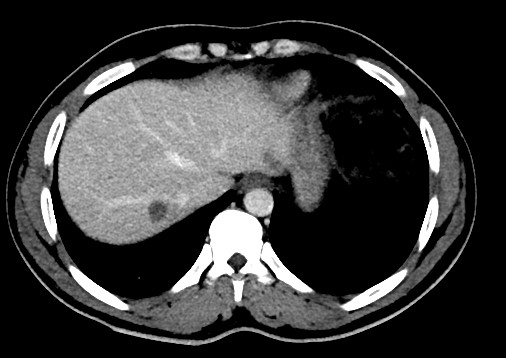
CT abdomen, portal venous phase, axial, coronal and sagittal views through a lesion, liver window, W 180 L 80.
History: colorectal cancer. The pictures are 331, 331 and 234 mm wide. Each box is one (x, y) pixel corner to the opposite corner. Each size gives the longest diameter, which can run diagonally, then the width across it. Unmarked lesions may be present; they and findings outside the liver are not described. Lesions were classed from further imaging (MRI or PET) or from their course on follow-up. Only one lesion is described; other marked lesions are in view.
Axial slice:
There is a round hypoattenuating lesion in the right liver lobe, measuring about 15 x 14 mm. It has about 50 HU lower attenuation than the background liver (50 versus 100 HU). Position: (149, 201) to (170, 222).
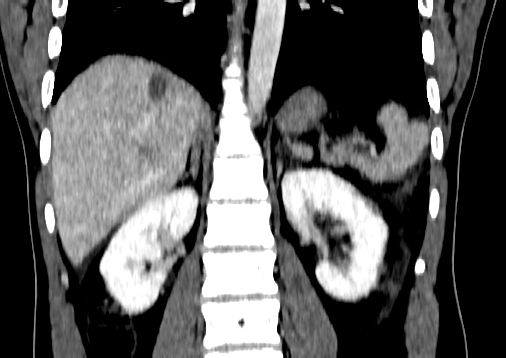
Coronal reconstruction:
20 x 15 mm. Its bounding box is (149, 70) to (170, 100).
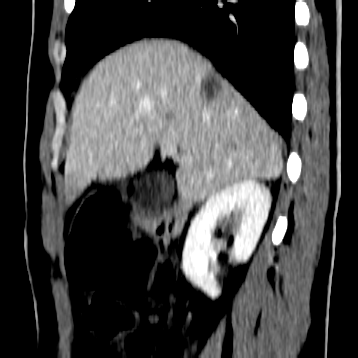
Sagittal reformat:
20 x 14 mm. Position: (201, 70) to (222, 100).
Conclusion: Over all its slices, the lesion spans 14 mm transverse, 14 mm anteroposterior and 20 mm craniocaudal, volume about 1.9 mL.
Outcome: It was classed as benign on MRI, PET or follow-up.